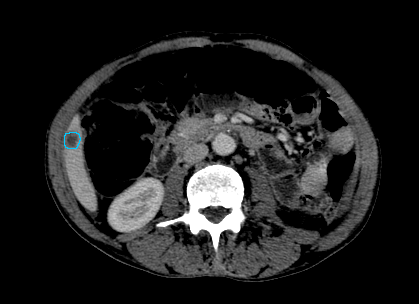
Abdominal CT, portal venous phase, axial image, liver window.
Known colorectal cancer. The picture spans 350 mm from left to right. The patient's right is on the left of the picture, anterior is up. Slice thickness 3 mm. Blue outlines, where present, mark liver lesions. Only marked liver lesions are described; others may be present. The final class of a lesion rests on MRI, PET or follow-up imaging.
{"findings": "There is a rounded hypoattenuating lesion in the right liver lobe, measuring about 14 x 12 mm.", "appearance": "It measures about 40 HU relative to about 70 HU in the adjacent liver.", "impression": "Rounded hypoattenuating lesion in the right liver lobe, up to 14 mm here.", "outcome": "It was classed as malignant on MRI, PET or follow-up."}